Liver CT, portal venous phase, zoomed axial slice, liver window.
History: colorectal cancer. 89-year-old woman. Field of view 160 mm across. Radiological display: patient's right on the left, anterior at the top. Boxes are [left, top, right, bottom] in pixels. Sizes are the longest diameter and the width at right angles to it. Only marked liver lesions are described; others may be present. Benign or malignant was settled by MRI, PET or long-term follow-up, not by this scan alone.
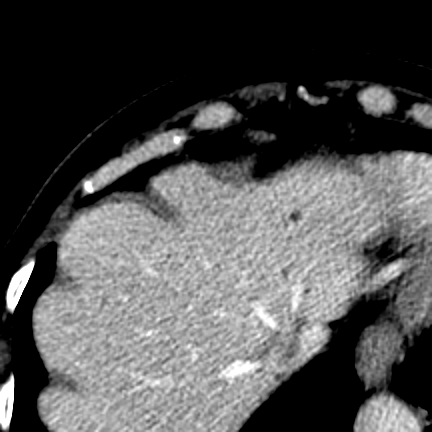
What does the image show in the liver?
Hypoattenuating lesion in the left hepatic lobe, about 0.4 cm.
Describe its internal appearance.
It is too small to characterize on this CT alone.
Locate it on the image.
Position: [288, 212, 299, 221].
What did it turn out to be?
MRI, PET or follow-up imaging showed it to be benign.